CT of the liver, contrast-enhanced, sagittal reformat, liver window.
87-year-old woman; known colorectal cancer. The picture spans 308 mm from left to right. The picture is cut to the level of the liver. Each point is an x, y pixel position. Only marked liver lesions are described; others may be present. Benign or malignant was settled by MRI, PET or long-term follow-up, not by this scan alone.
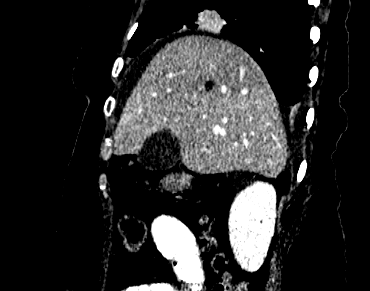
{"findings": "A markedly hypoattenuating lesion is seen in the right hepatic lobe; it measures about 11 by 9 mm on this plane.", "appearance": "Its attenuation is about 10 HU; the background liver is about 90 HU. It is well defined.", "position": "(208, 85).", "impression": "Markedly hypoattenuating lesion of 11 mm in the right hepatic lobe.", "outcome": "Benign lesion."}